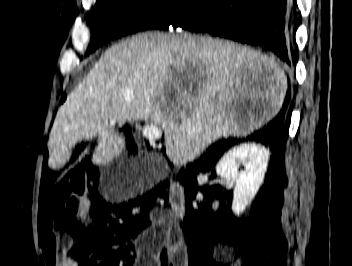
Liver CT with intravenous contrast, portal venous phase, sagittal reformatted image, liver window.
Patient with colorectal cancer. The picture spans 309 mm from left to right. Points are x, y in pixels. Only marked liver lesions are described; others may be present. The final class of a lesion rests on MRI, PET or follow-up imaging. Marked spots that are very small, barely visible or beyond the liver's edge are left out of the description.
Findings: This plane shows two marked areas that are joined on neighboring planes. (1) 72 x 56 mm heterogeneous mass in the right lobe, at (247, 102). (2) 64 x 44 mm hypoattenuating lesion in the right hepatic lobe, about 45 HU, at (183, 86). Most of part 1 measures between 30 and 60 HU, relative to about 65 HU in the background liver.
Final class: The lesion proved malignant.